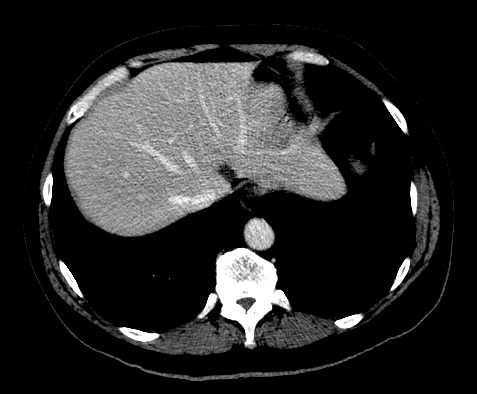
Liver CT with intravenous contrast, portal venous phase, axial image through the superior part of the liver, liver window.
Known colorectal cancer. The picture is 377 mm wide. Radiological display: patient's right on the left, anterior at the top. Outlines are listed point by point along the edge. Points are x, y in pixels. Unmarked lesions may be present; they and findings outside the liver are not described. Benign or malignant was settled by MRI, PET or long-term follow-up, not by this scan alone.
FINDINGS: Oval markedly hypoattenuating lesion in the left lobe, about 15 by 9 mm. Its attenuation is about 10 HU; the background liver is about 90 HU. It is well circumscribed. Its outline runs through 225,164 227,164 234,171 236,175 234,178 228,179 220,171 220,166.
Summary: Oval markedly hypoattenuating lesion in the left lobe, up to 15 mm here.
Outcome: On further imaging or long-term follow-up, it proved benign.